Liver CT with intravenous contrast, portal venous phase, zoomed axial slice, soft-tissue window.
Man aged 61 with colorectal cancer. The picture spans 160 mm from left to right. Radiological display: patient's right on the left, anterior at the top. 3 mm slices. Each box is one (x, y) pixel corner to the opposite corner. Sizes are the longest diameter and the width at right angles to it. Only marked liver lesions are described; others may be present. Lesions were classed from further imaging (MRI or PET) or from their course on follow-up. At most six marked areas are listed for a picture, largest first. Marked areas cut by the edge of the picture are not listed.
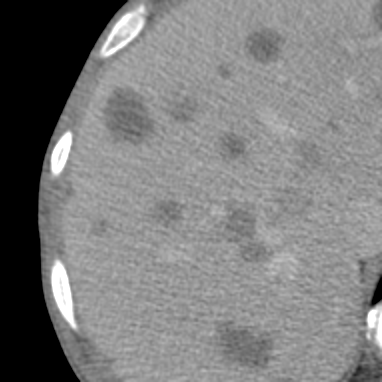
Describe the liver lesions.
At least ten marked liver lesions are seen on this slice. (1) Hypoattenuating focal lesion, 2.5 x 2.1 cm, in the right hepatic lobe, within (104, 90) to (155, 145). (2) 2.6 x 1.9 cm oval hypoattenuating lesion in the right lobe, about 35 HU, within (216, 322) to (271, 369). (3) Hypoattenuating lesion, 2.5 x 1.2 cm, about 50 HU, in the right lobe, with the slice passing through its inferior margin, within (226, 210) to (267, 263). (4) Hypoattenuating lesion, 1.4 x 1.3 cm, about 30 HU, in the liver, within (248, 32) to (283, 63). (5) 1.3 x 1.2 cm round hypoattenuating lesion in the right hepatic lobe, about 55 HU, with the slice passing through its inferior margin, within (170, 94) to (197, 123). (6) 1.4 x 1.0 cm oval hypoattenuating lesion in the liver, about 60 HU, within (296, 140) to (323, 171).
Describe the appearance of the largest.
Lesion 1 has about 60 HU lower attenuation than the background liver (35 versus 95 HU).
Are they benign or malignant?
On further imaging or long-term follow-up, all of them proved malignant.